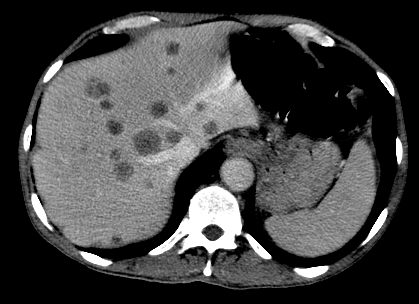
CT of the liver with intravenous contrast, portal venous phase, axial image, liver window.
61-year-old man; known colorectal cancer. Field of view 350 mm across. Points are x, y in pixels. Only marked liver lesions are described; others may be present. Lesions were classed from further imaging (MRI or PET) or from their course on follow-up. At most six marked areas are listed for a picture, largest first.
This slice shows 12 marked areas in the liver. Areas 1 and 3 join outside this slice. (1) Rounded hypoattenuating lesion, 25 x 24 mm, in the liver, at (147, 143). (2) Heterogeneous mass lesion, 31 x 21 mm, mostly 35 to 60 HU, in the right hepatic lobe, at (97, 90). (3) Hypoattenuating lesion, 28 x 18 mm, in the right liver lobe, at (123, 169). (4) Hypoattenuating focal lesion, 15 x 12 mm, in the right hepatic lobe, at (114, 127). (5) 14 x 12 mm hypoattenuating focal lesion in the liver, at (159, 109). (6) 13 x 11 mm hypoattenuating lesion in the liver, at (211, 129). Area 1 measures about 45 HU relative to about 90 HU in the background liver. All of them were classed as malignant.